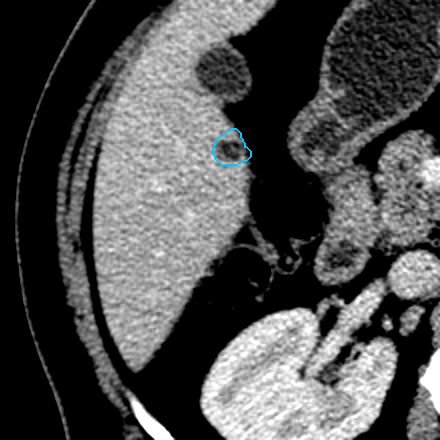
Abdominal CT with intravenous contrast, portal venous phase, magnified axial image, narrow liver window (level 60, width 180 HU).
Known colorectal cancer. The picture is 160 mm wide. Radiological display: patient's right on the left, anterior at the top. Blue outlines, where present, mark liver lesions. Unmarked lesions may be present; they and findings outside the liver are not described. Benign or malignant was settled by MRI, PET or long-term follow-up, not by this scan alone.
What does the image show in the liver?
This slice shows a hypoattenuating lesion of about 9 mm in the right lobe, subcapsular.
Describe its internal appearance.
It is under 1 cm, too small to characterize on CT.
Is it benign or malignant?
MRI, PET or follow-up imaging showed it to be benign.